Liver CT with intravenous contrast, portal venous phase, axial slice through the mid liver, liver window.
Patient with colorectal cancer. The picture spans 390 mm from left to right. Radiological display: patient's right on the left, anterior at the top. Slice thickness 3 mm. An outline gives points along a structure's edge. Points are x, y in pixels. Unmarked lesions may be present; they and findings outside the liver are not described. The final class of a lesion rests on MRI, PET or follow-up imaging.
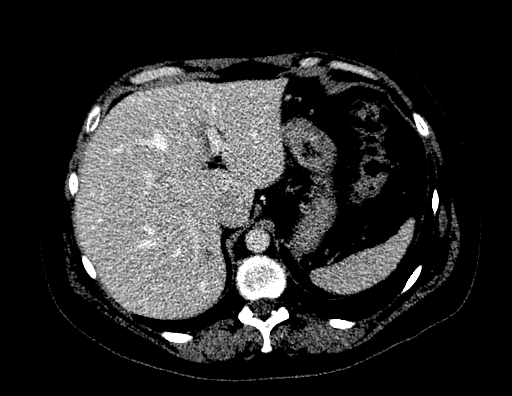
FINDINGS: This slice shows a hypoattenuating lesion of about 9 mm in the liver. It is too small to characterize. Its outline runs through (205, 250) (213, 252) (214, 256) (209, 260) (205, 259) (203, 253).
Impression: Hypoattenuating lesion in the liver, 9 mm on this slice.
Outcome: On further imaging or long-term follow-up, it proved malignant.